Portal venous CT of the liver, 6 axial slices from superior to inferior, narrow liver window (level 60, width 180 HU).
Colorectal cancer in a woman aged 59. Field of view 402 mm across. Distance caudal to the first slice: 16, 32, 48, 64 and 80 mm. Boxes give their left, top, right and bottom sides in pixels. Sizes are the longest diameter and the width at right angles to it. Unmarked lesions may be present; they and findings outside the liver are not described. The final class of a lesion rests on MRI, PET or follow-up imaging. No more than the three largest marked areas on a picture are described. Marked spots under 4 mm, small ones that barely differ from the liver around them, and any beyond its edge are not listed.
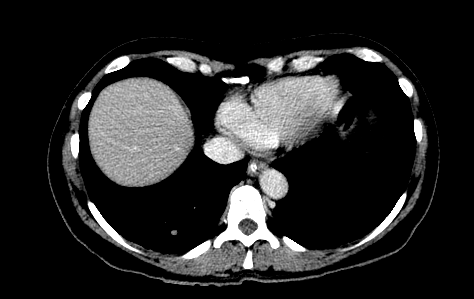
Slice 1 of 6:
No focal lesion was marked in the liver shown.
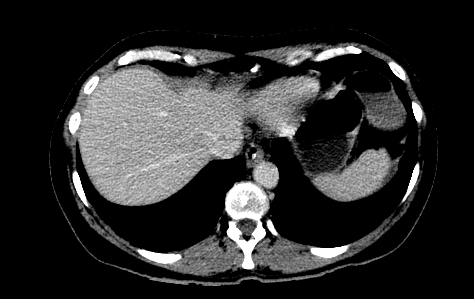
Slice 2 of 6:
No liver lesion is outlined on this slice.
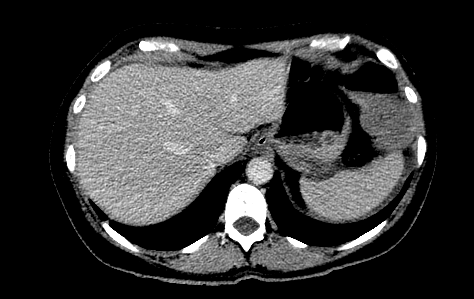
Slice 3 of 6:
No focal liver lesion is marked on this slice.
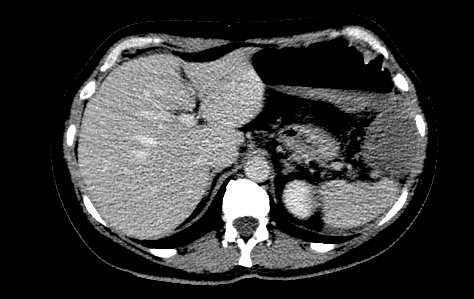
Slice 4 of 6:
No focal liver lesion is marked on this slice.
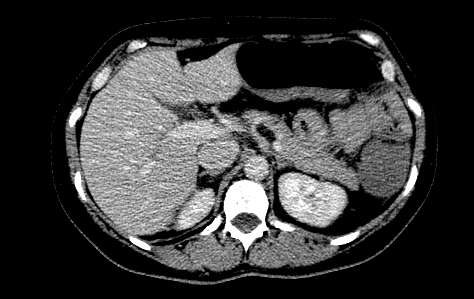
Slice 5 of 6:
No focal liver lesion is marked on this slice.
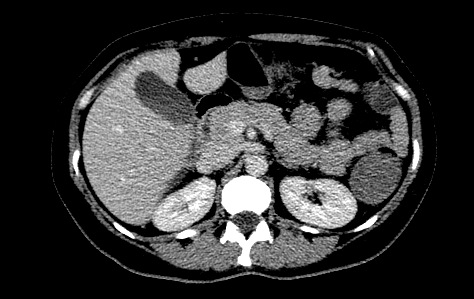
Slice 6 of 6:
No focal lesion was marked in the liver shown.
Impression: No focal liver lesion, benign or malignant, was marked in this scan.